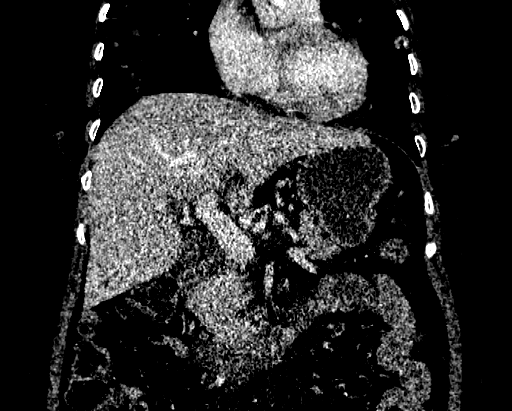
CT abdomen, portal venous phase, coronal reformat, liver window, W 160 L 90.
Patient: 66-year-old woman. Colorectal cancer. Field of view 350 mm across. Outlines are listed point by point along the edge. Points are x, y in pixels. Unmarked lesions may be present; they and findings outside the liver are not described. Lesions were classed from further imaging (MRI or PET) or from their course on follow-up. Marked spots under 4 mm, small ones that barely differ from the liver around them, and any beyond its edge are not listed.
Hypoattenuating lesion in the right lobe, inferiorly, about 6 by 3 mm. This is a plane through the posterior margin of the lesion. Outline: (102, 281) (109, 281) (109, 284) (102, 284). On further imaging or long-term follow-up, it proved benign.